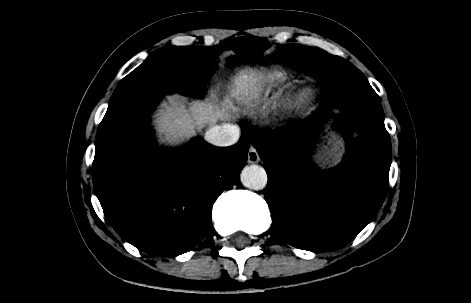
Portal venous liver CT, axial image, liver window.
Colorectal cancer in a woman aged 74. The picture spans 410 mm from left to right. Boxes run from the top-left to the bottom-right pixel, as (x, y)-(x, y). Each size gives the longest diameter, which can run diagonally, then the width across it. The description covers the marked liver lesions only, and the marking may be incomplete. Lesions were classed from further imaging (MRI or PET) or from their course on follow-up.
FINDINGS: There is a hypoattenuating lesion in the right hepatic lobe, measuring about 5 x 3 mm. It is too small to characterize. Its bounding box is (162, 133)-(164, 137).
Impression: Hypoattenuating lesion of 5 mm in the right hepatic lobe.
Outcome: It was classed as benign on MRI, PET or follow-up.